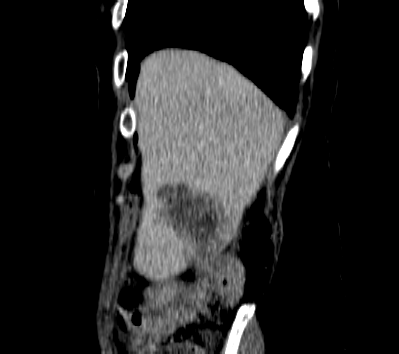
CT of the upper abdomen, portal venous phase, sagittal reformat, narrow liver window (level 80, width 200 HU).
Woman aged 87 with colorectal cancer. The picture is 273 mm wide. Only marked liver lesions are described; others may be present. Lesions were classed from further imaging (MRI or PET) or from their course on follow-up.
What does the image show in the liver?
Heterogeneous mass in the right lobe, about 61 x 38 mm.
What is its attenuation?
It measures mostly 30 to 60 HU, relative to about 95 HU in the background liver.
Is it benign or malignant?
On further imaging or long-term follow-up, it proved malignant.